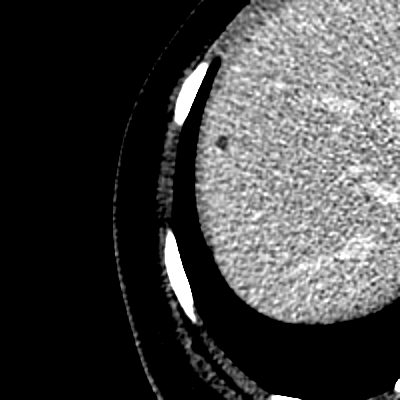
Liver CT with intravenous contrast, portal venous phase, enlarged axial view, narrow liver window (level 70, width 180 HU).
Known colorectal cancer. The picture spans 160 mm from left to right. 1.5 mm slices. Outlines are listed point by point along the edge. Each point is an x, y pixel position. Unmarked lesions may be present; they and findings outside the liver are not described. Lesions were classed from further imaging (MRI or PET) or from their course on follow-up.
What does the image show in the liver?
Hypoattenuating focal lesion in the right lobe, about 7 mm.
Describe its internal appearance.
It is under 1 cm, too small to characterize on CT.
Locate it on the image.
Its edge follows (222, 134) (229, 138) (227, 151) (218, 151) (214, 147) (216, 138).
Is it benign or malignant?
It was classed as benign on MRI, PET or follow-up.